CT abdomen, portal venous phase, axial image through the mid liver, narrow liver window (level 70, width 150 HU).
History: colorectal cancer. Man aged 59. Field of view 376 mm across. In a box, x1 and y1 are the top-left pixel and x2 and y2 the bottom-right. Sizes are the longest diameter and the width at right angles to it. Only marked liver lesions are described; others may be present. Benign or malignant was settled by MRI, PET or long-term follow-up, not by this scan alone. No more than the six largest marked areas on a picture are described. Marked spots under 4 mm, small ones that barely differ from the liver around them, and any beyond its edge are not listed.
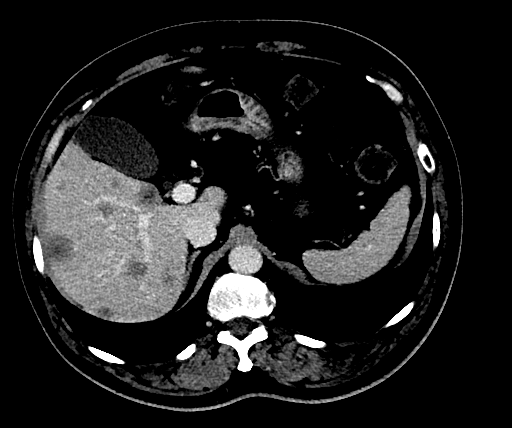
FINDINGS: At least seven marked liver lesions are seen on this slice. (1) 22 by 18 mm hypoattenuating focal lesion in the right hepatic lobe, within x1=49 y1=230 x2=74 y2=258. (2) 18 by 16 mm round hypoattenuating lesion in the right lobe, subcapsular, within x1=137 y1=185 x2=158 y2=208. (3) Hypoattenuating focal lesion, 18 by 13 mm, in the right liver lobe, posteriorly, within x1=125 y1=256 x2=147 y2=278. (4) 13 by 10 mm hypoattenuating lesion in the right lobe, within x1=99 y1=202 x2=115 y2=216. (5) 11 by 10 mm hypoattenuating lesion in the right hepatic lobe, posteriorly, with the slice passing through its superior margin, within x1=163 y1=271 x2=176 y2=284. (6) Ovoid hypoattenuating focal lesion, 11 by 6 mm, in the right lobe, posteriorly, within x1=98 y1=307 x2=112 y2=315. Lesion 1 has about 30 HU lower attenuation than the background liver (50 versus 80 HU).
Summary: Multiple liver lesions in the right lobe, up to 22 mm here. All are hypoattenuating to the liver.
Final classification: All of them were malignant.